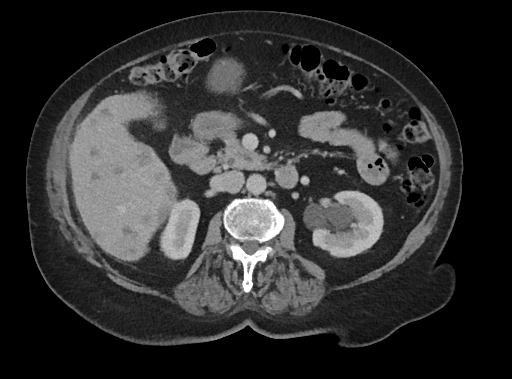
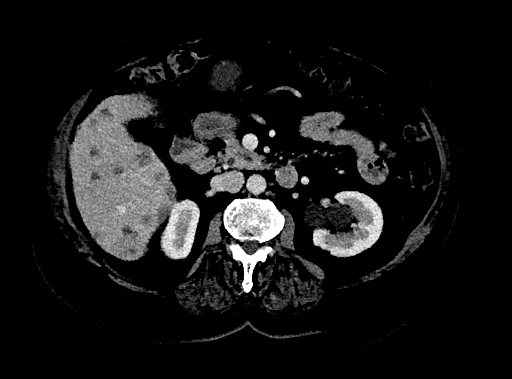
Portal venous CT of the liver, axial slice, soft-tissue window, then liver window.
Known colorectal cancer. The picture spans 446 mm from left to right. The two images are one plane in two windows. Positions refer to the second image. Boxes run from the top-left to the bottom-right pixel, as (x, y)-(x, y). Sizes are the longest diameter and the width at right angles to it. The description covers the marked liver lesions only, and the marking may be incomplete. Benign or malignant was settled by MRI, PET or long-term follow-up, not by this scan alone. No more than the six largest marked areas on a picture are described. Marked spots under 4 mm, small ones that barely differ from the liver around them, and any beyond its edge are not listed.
Findings: At least ten marked liver lesions are seen on this slice. (1) 13 by 12 mm round hypoattenuating focal lesion in the right liver lobe, within (137, 152)-(151, 165). (2) Oval hypoattenuating focal lesion, 14 by 8 mm, about 35 HU, in the right liver lobe, with the slice passing through its superior margin, within (122, 226)-(137, 236). (3) 9 mm hypoattenuating lesion in the right hepatic lobe, within (142, 214)-(151, 223). (4) 9 mm hypoattenuating lesion in the right hepatic lobe, within (115, 167)-(123, 174). (5) Hypoattenuating lesion, 8 mm, in the right lobe, within (90, 147)-(98, 156). (6) 8 mm hypoattenuating focal lesion in the right liver lobe, within (91, 173)-(99, 180). Lesions 3, 5 and 6 are too small to characterize on this CT alone. Lesion 1 measures about 50 HU relative to about 80 HU in the background liver.
Conclusion: Multiple liver lesions in the right lobe, up to 14 mm here. All are hypoattenuating to the liver.
Final class: All of them were malignant.